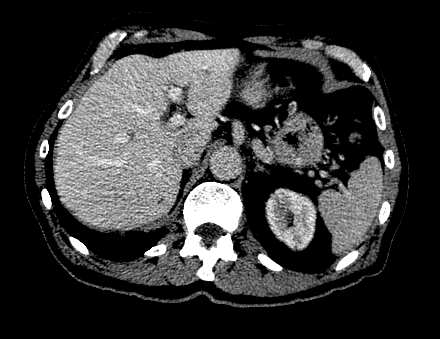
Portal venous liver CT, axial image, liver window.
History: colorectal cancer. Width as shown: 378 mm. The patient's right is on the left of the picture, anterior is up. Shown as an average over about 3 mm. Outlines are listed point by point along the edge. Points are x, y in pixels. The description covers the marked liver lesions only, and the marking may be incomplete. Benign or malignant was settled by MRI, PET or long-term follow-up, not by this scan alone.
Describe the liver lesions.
Hypoattenuating focal lesion in the right liver lobe, about 0.7 x 0.4 cm.
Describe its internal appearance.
It is under 1 cm, too small to characterize on CT.
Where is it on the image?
Its edge follows 160,197 162,197 163,199 160,203 158,203 158,200.
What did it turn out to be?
It was classed as benign on MRI, PET or follow-up.